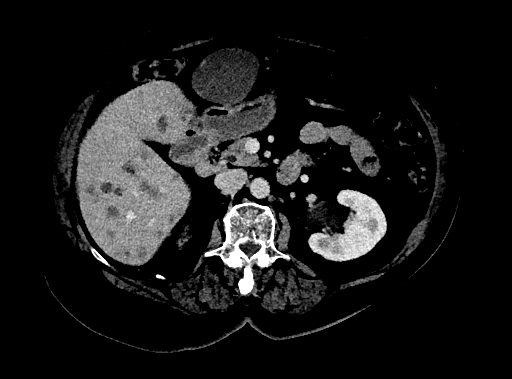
Abdominal CT, portal venous phase, transverse slice, liver window.
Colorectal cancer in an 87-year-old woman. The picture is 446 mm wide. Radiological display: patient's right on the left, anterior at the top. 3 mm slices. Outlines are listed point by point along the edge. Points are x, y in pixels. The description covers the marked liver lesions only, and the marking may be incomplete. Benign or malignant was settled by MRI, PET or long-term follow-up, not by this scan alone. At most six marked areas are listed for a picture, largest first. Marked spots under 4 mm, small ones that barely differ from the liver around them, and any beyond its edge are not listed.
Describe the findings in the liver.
This slice shows at least eight marked areas in the liver. Some of them are parts of one outlined lesion. (1) 62 by 50 mm hypoattenuating lesion in the left liver lobe, extending to the liver capsule, outline (230, 48) (246, 50) (254, 54) (258, 60) (258, 67) (252, 81) (252, 84) (243, 99) (235, 104) (226, 105) (215, 102) (201, 94) (193, 86) (192, 79) (194, 72) (199, 68) (207, 56) (217, 50). (2) 20 by 9 mm hypoattenuating lesion in the right hepatic lobe, with the slice passing through its inferior margin, outline (108, 182) (112, 185) (113, 189) (117, 188) (121, 189) (120, 196) (115, 194) (112, 191) (108, 193) (104, 193) (101, 190) (101, 186) (104, 183). (3) Ovoid hypoattenuating lesion, 14 by 10 mm, in the liver, outline (161, 117) (164, 117) (167, 122) (167, 127) (164, 132) (160, 132) (156, 125) (157, 121). (4) 17 by 8 mm hypoattenuating focal lesion in the right liver lobe, with the slice passing through its inferior margin, outline (144, 184) (147, 184) (157, 189) (158, 195) (156, 197) (153, 197) (145, 190) (143, 190). (5) Rounded hypoattenuating lesion, 12 by 10 mm, in the right lobe, outline (111, 206) (117, 208) (118, 217) (114, 218) (108, 216) (108, 207). (6) Ovoid hypoattenuating lesion, 12 by 9 mm, in the right lobe, outline (129, 162) (135, 167) (134, 174) (127, 173) (123, 168).
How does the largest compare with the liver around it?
Area 1's attenuation is about 20 HU; the background liver is about 80 HU.
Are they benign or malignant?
On further imaging or long-term follow-up, all of them proved malignant.